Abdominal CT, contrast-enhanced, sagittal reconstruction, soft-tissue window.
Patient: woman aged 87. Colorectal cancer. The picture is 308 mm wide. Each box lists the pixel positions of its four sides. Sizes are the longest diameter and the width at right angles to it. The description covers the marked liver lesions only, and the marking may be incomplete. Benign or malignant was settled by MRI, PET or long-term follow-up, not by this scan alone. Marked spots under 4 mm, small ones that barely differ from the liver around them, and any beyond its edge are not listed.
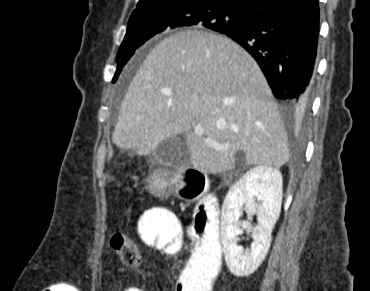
Findings: There is a round markedly hypoattenuating focal lesion in the right lobe, in its inferior part, posteriorly, measuring about 15 x 15 mm. It measures about 10 HU relative to about 100 HU in the background liver. Its margin is well defined. Location on the image: left=232, top=150, right=249, bottom=166.
Summary: Round markedly hypoattenuating focal lesion of 15 mm in the right lobe.
Outcome: MRI, PET or follow-up imaging showed it to be benign.